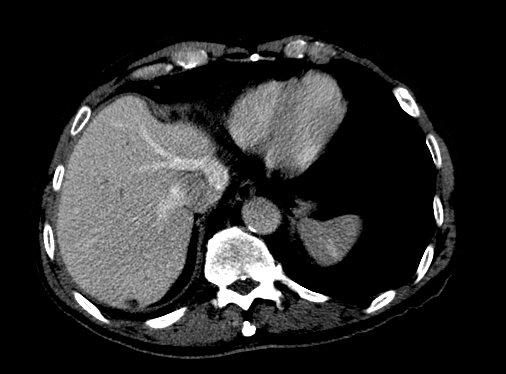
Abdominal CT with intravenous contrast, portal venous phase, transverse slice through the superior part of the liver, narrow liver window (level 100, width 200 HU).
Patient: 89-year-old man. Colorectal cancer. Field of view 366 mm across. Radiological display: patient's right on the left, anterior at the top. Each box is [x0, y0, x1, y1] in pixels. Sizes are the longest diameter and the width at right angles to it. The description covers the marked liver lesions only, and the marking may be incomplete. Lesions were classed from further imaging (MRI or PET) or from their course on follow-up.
Findings: This slice shows an oval hypoattenuating focal lesion of about 11 x 9 mm in the right hepatic lobe, posteriorly, subcapsular. Its attenuation is about 35 HU; the background liver is about 110 HU. It is well defined. Location on the image: [124, 299, 139, 310].
Conclusion: Oval hypoattenuating focal lesion of 11 mm in the right hepatic lobe.
Final classification: Benign.